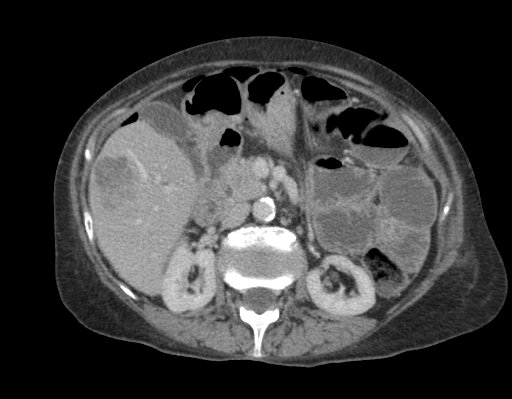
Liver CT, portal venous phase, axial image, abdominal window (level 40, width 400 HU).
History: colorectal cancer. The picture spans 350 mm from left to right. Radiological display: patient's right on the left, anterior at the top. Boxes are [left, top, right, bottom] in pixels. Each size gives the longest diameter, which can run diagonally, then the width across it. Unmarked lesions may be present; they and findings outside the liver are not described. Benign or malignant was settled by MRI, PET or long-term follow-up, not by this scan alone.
There is a heterogeneous mass lesion in the right hepatic lobe, measuring about 44 by 33 mm. Most of it measures between 40 and 80 HU, relative to about 95 HU in the background liver. Its bounding box is [94, 156, 137, 218]. It was classed as malignant.